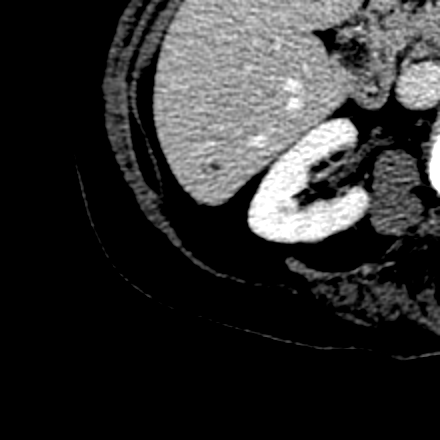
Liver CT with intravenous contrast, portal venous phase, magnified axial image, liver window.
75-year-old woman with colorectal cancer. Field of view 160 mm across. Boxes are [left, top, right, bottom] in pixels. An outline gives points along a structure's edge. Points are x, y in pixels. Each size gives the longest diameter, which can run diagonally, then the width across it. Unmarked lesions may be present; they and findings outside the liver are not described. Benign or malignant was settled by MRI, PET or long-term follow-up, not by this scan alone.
{"findings": "Two marked liver lesions are seen on this slice. (1) Markedly hypoattenuating focal lesion, 12 by 11 mm, in the liver, with the slice passing through its inferior margin, outline 350,40 357,40 371,52 369,65 359,73 344,69 340,61 340,52. (2) 5 mm hypoattenuating lesion in the right liver lobe, posteriorly, within [210, 162, 221, 171]. Lesion 2 is under 1 cm, too small to characterize on CT.", "appearance": "Lesion 1 has about 70 HU lower attenuation than the adjacent liver (15 versus 85 HU). Its margin is well defined.", "impression": "Two liver lesions, the larger 12 mm on this slice.", "outcome": "On further imaging or long-term follow-up, both proved benign."}